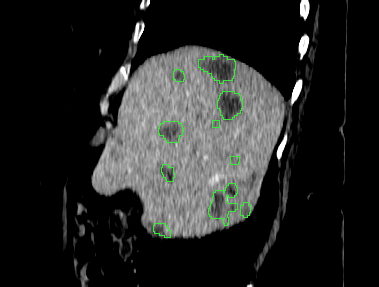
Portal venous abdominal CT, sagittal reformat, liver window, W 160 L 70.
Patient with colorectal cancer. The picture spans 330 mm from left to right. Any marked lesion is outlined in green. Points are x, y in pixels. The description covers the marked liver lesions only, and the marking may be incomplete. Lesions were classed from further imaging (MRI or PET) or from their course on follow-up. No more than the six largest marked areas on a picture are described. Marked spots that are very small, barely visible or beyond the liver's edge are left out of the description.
At least seven marked areas are seen in the liver on this plane. Areas 3 and 4 join outside this plane. (1) 33 x 23 mm hypoattenuating lesion in the right liver lobe, at (222, 69). (2) Irregular heterogeneous lesion, 37 x 24 mm, mostly 25 to 60 HU, in the right hepatic lobe, at (219, 208). (3) Round hypoattenuating focal lesion, 25 x 22 mm, in the right hepatic lobe, at (229, 103). (4) Round hypoattenuating lesion, 20 x 18 mm, in the right liver lobe, at (171, 130). (5) Hypoattenuating focal lesion, 15 x 9 mm, in the right liver lobe, at (168, 172). (6) Hypoattenuating focal lesion, 14 x 7 mm, in the right hepatic lobe, with the plane passing through its left margin, at (159, 228). Area 1's attenuation is about 30 HU; the background liver is about 70 HU. All of them were classed as malignant on MRI, PET or follow-up.